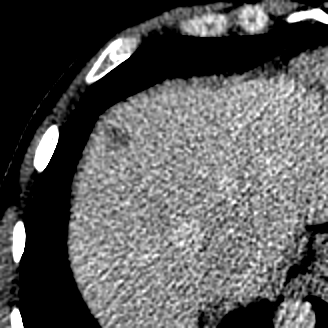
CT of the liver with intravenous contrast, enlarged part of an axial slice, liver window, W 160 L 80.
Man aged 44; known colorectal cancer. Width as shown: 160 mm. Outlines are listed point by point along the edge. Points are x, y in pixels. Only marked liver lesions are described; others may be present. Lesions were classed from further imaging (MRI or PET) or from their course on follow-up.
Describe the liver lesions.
A rounded hypoattenuating lesion is seen in the liver; it measures about 14 x 13 mm on this slice.
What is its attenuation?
Its attenuation is about 60 HU; the background liver is about 90 HU.
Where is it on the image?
Its outline runs through (112, 122) (121, 122) (124, 126) (127, 126) (131, 141) (125, 147) (119, 149) (108, 149) (106, 147) (104, 134) (106, 128).
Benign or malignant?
MRI, PET or follow-up imaging showed it to be malignant.